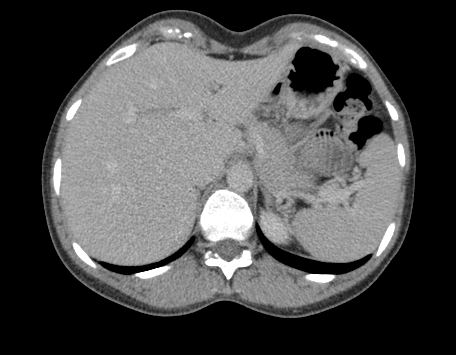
Portal venous liver CT, axial slice, soft-tissue window.
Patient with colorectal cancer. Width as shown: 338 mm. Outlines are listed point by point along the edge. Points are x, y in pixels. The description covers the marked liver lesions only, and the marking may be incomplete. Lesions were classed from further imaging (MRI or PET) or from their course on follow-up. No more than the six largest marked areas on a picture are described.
Findings: No focal liver lesion is marked on this slice. Liver attenuation is about 90 HU.